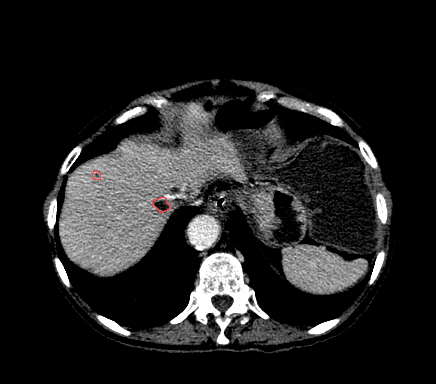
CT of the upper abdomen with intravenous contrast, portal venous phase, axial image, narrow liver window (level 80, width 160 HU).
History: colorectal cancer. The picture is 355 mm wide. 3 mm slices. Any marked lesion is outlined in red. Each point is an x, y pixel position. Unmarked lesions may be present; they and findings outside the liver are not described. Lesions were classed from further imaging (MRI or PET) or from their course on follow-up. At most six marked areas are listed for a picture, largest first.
Two focal liver lesions are marked on this slice. (1) 14 x 10 mm ovoid markedly hypoattenuating focal lesion in the liver, near the hepatic dome, at (161, 204). (2) Hypoattenuating lesion, 5 x 3 mm, in the right lobe, near the dome, at (96, 175). Lesion 2 is under 1 cm, too small to characterize on CT. Lesion 1 has about 80 HU lower attenuation than the background liver (5 versus 85 HU). Its margin is well defined. Both were classed as benign on MRI, PET or follow-up.